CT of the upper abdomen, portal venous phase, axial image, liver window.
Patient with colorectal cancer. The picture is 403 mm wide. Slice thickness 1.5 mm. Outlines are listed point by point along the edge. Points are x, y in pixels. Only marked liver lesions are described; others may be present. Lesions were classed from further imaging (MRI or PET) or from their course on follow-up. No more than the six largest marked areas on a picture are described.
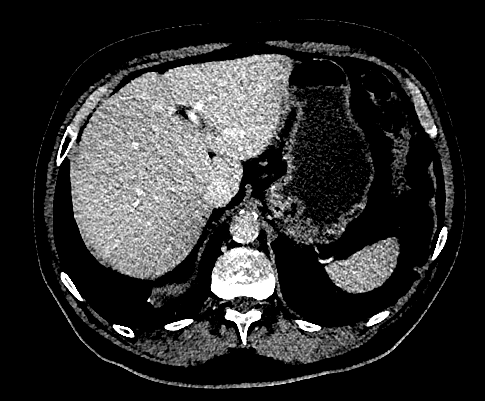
No liver lesion was outlined on this slice. The liver measures about 85 HU.